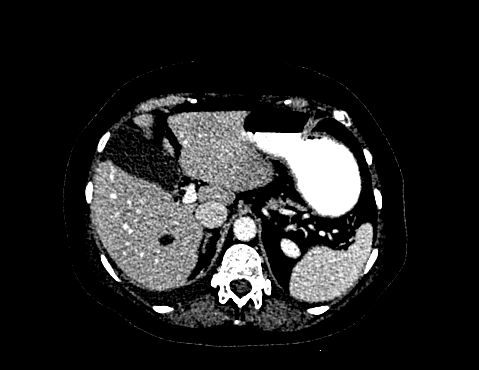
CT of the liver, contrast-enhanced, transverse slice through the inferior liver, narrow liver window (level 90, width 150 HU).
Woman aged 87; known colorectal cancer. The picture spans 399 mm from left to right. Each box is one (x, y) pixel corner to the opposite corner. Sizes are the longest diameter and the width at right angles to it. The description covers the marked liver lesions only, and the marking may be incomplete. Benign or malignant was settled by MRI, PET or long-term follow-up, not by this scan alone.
Description: This slice shows an oval hypoattenuating lesion of about 16 x 12 mm in the right liver lobe, inferiorly, posteriorly. It has about 85 HU lower attenuation than the background liver (15 versus 100 HU). Its margin is well defined. Its bounding box is (157, 232) to (175, 246).
IMPRESSION: Oval hypoattenuating lesion of 16 mm in the right liver lobe.
Final classification: It proved benign.